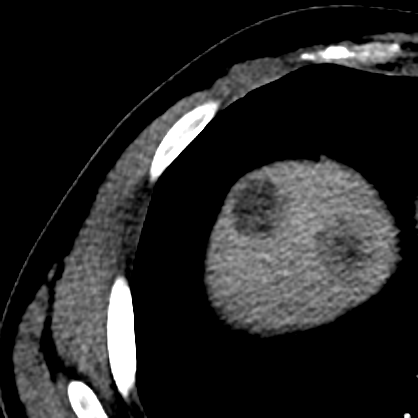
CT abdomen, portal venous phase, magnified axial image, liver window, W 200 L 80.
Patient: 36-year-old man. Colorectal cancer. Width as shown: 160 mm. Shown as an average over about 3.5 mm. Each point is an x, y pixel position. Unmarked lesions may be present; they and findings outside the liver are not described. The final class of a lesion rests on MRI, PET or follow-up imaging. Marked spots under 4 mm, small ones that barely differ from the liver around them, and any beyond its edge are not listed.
Liver: This slice shows at least three marked liver lesions. (1) Hypoattenuating focal lesion, 23 x 22 mm, in the right lobe, anteriorly, subcapsular, at (258, 206). (2) Oval heterogeneous lesion, 23 x 17 mm, mostly 30 to 50 HU, in the liver, at (341, 247). (3) 11 x 8 mm oval hypoattenuating lesion in the right liver lobe, subcapsular, about 25 HU, with the slice passing through its superior margin, at (207, 277). Lesion 1's attenuation is about 30 HU; the background liver is about 80 HU.
Conclusion: Multiple liver lesions, up to 23 mm here.
Outcome: MRI, PET or follow-up imaging showed all of them to be malignant.